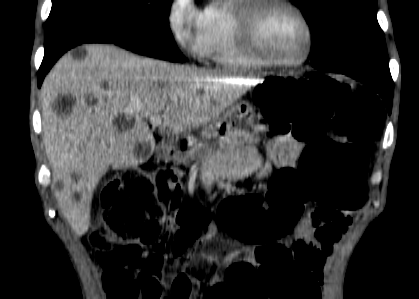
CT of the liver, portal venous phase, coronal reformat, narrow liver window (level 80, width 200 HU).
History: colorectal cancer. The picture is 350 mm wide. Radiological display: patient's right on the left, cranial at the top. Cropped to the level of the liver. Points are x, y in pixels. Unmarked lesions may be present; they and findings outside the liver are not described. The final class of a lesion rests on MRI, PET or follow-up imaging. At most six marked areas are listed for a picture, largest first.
- Findings: Ten marked areas are seen in the liver on this plane. Some of them join outside this plane. (1) Hypoattenuating lesion, 24 by 20 mm, in the right hepatic lobe, at (64, 104). (2) Rounded hypoattenuating lesion, 18 by 16 mm, about 35 HU, in the right hepatic lobe, at (122, 121). (3) 16 by 16 mm rounded hypoattenuating focal lesion in the liver, about 35 HU, at (142, 149). (4) 14 by 13 mm hypoattenuating lesion in the right hepatic lobe, subcapsular, about 35 HU, at (80, 52). (5) Hypoattenuating lesion, 13 by 13 mm, about 55 HU, in the right lobe, at (91, 97). (6) Round hypoattenuating lesion, 10 by 9 mm, about 55 HU, in the right liver lobe, at (75, 175).
- Appearance: Area 1 has about 50 HU lower attenuation than the background liver (40 versus 90 HU).
- Impression: Multiple liver lesions in both lobes, up to 24 mm here. All are hypoattenuating to the liver.
- Outcome: All of them were malignant.